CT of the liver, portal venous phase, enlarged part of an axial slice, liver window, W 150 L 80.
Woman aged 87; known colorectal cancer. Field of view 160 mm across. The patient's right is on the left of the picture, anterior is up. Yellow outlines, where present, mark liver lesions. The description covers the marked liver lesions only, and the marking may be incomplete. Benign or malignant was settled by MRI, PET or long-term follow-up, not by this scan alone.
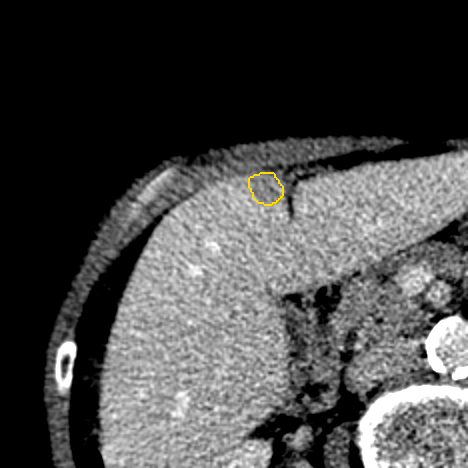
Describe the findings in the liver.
Rounded mildly hypoattenuating lesion in the liver, about 1.1 x 1.0 cm.
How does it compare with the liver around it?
It measures about 80 HU relative to about 100 HU in the background liver.
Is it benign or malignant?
Benign lesion.